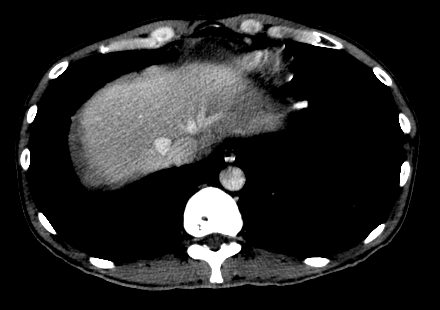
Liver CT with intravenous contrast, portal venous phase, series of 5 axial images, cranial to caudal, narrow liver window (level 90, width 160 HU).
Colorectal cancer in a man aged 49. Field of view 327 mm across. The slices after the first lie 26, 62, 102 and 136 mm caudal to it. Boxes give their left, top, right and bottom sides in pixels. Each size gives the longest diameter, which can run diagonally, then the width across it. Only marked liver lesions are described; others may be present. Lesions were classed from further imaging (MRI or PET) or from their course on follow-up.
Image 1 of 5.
No focal liver lesion is marked on this slice.
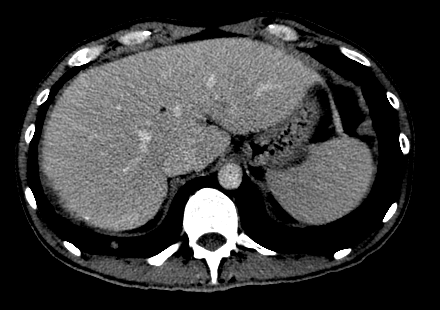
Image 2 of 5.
Hypoattenuating lesion in the liver, about 5 mm. It is under 1 cm, too small to characterize on CT. Location on the image: left=160, top=106, right=165, bottom=111. It was classed as benign on MRI, PET or follow-up.
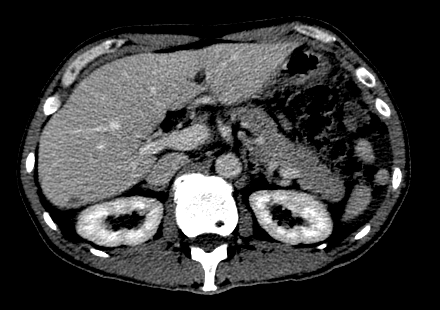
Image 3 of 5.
This slice shows a hypoattenuating lesion of about 12 by 6 mm in the right liver lobe. It has about 30 HU lower attenuation than the background liver (65 versus 95 HU). Position: left=67, top=196, right=82, bottom=203. It proved to be malignant.
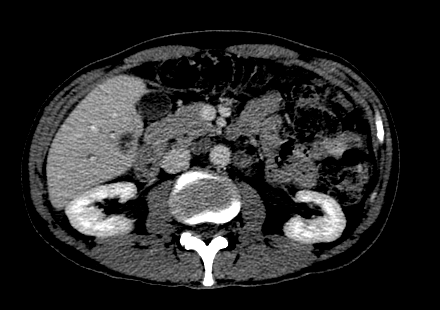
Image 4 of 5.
A hypoattenuating focal lesion is seen in the right liver lobe; it measures about 21 by 11 mm on this slice. It has about 40 HU lower attenuation than the background liver (55 versus 95 HU). Location on the image: left=120, top=129, right=135, bottom=156. It proved malignant.
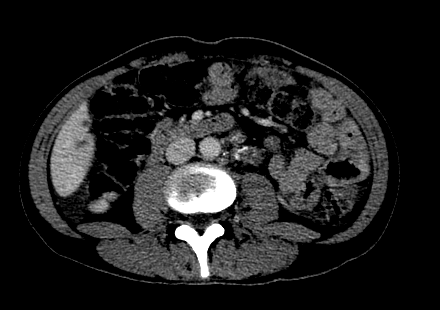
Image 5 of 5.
This slice shows two marked liver lesions. (1) Hypoattenuating lesion, 8 by 6 mm, in the right hepatic lobe, within left=77, top=139, right=86, bottom=146. (2) Hypoattenuating lesion, 6 mm, in the right liver lobe, within left=83, top=120, right=90, bottom=126. Lesion 2 is under 1 cm, too small to characterize on CT. Both proved malignant.
Impression: These slices show five marked liver lesions. The largest has a longest axial diameter of 21 mm over all slices and a craniocaudal extent of 12 mm; its volume is about 1.6 mL.
Outcome: Four proved malignant and one benign.